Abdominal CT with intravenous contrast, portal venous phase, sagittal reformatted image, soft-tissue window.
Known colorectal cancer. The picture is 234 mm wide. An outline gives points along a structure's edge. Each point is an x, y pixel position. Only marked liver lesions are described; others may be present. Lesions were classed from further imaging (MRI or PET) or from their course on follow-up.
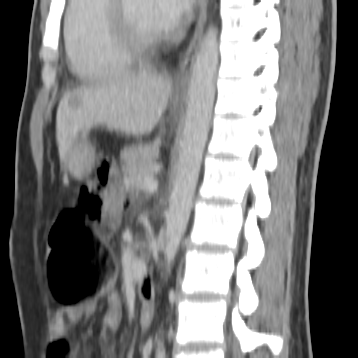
{"findings": "There is a round hypoattenuating focal lesion in the left hepatic lobe, measuring about 11 x 10 mm.", "appearance": "It has about 40 HU lower attenuation than the background liver (70 versus 110 HU).", "position": "Its edge follows 71,92 79,92 83,98 81,106 69,106 68,98.", "impression": "Round hypoattenuating focal lesion in the left hepatic lobe, up to 11 mm here.", "outcome": "MRI, PET or follow-up imaging showed it to be benign."}